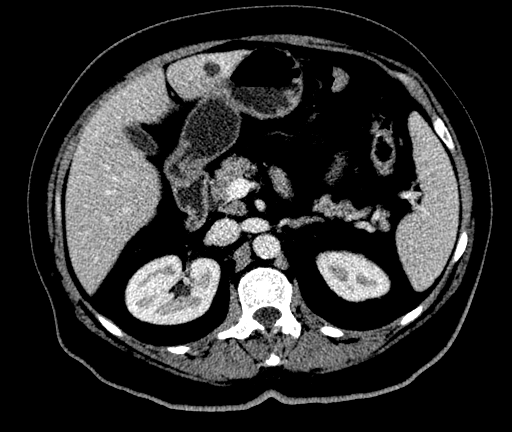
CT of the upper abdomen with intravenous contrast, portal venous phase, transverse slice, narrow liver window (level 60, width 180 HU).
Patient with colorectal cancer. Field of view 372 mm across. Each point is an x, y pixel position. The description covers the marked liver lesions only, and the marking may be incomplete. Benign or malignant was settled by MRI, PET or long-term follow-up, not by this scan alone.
FINDINGS: A round markedly hypoattenuating lesion is seen in the left lobe; it measures about 1.4 x 1.4 cm on this slice. It measures about 20 HU relative to about 85 HU in the background liver. Its margin is well defined. Location on the image: (212, 69).
Impression: Round markedly hypoattenuating lesion in the left lobe, up to 1.4 cm here.
Final classification: Benign.